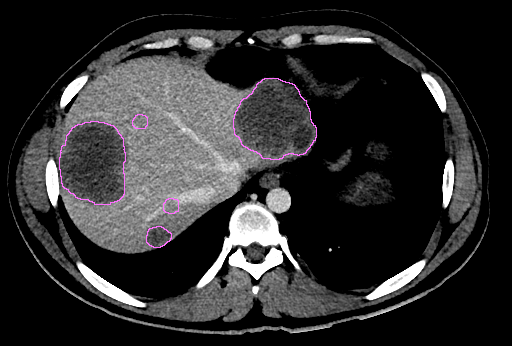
CT of the liver with intravenous contrast, portal venous phase, axial slice, narrow liver window (level 80, width 200 HU).
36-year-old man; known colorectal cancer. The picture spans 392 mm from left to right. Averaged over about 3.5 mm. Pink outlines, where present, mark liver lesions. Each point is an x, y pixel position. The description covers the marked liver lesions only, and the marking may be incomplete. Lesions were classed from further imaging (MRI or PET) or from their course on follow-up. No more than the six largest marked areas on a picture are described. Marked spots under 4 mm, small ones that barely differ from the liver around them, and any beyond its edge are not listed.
FINDINGS: This slice shows at least three marked liver lesions. (1) 64 by 60 mm round hypoattenuating lesion in the liver, extending to the liver capsule, at (274, 121). (2) 65 by 58 mm rounded hypoattenuating mass lesion in the right hepatic lobe, at (91, 163). (3) 18 by 15 mm hypoattenuating lesion in the right liver lobe, posteriorly, subcapsular, at (157, 237). Lesion 1 measures about 30 HU relative to about 90 HU in the background liver.
Conclusion: Multiple liver lesions, up to 65 mm here. All are hypoattenuating to the liver.
Final classification: All of them were malignant.